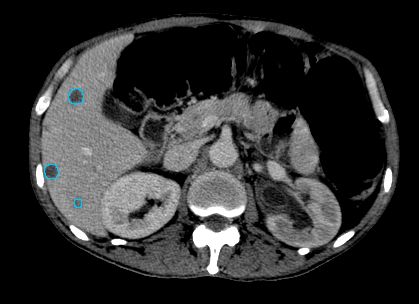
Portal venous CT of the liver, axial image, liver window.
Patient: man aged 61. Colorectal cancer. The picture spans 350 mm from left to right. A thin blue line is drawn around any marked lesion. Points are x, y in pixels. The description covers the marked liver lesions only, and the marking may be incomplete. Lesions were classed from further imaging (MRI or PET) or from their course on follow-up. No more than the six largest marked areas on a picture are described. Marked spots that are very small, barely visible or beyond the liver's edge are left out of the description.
Description: At least two marked liver lesions are seen on this slice. (1) Round hypoattenuating focal lesion, 12 by 12 mm, in the right lobe, at (76, 96). (2) 12 by 11 mm hypoattenuating lesion in the right liver lobe, about 35 HU, at (51, 171). Lesion 1's attenuation is about 40 HU; the background liver is about 90 HU.
Conclusion: Multiple liver lesions in the right lobe, up to 12 mm here.
Outcome: Both were classed as malignant on MRI, PET or follow-up.